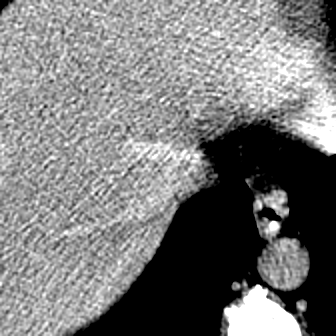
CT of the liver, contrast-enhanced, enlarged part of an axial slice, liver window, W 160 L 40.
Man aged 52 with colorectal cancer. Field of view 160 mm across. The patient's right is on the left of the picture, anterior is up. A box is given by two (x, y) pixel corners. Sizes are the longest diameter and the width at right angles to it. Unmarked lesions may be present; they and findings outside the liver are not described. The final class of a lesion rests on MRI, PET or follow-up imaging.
FINDINGS: A hypoattenuating lesion is seen in the liver; it measures about 10 x 6 mm on this slice. Its bounding box is (140, 128)-(159, 143).
IMPRESSION: Hypoattenuating lesion of 10 mm in the liver.
Outcome: It was classed as benign on MRI, PET or follow-up.